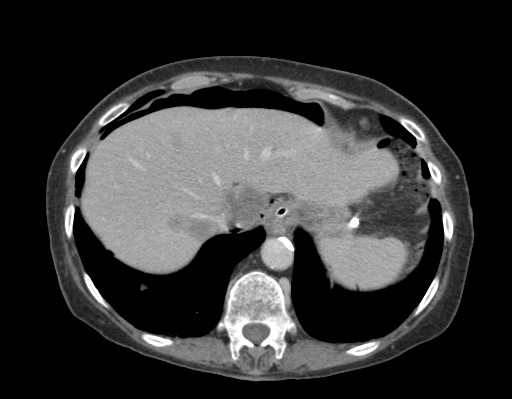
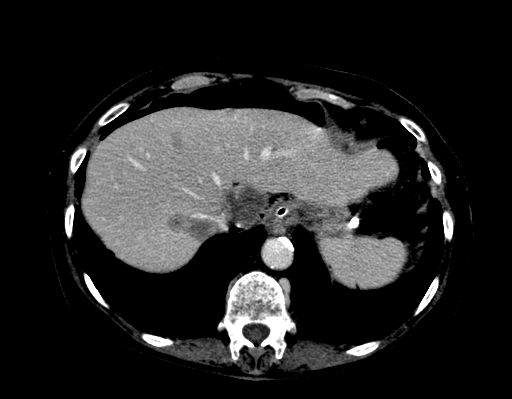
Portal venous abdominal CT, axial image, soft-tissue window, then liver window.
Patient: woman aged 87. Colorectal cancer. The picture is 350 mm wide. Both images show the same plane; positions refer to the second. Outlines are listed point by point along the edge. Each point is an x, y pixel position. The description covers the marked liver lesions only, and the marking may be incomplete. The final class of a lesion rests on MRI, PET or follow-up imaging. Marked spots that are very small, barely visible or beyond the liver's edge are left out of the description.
{"findings": "This slice shows at least three marked liver lesions. (1) 3.2 x 2.8 cm rounded hypoattenuating mass lesion in the liver, subcapsular, outline (246, 186) (255, 188) (267, 195) (268, 204) (254, 223) (249, 227) (242, 227) (241, 225) (238, 225) (230, 220) (228, 215) (225, 213) (224, 202) (227, 199) (228, 194) (232, 191) (237, 191). (2) Hypoattenuating focal lesion, 1.6 x 1.4 cm, about 55 HU, in the liver, outline (194, 219) (207, 221) (210, 224) (208, 234) (200, 240) (191, 235) (188, 231) (189, 223). (3) Round hypoattenuating lesion, 1.1 x 1.0 cm, about 65 HU, in the right hepatic lobe, outline (176, 215) (182, 217) (183, 223) (182, 229) (176, 231) (169, 227) (170, 219).", "appearance": "Lesion 1's attenuation is about 40 HU; the background liver is about 90 HU.", "impression": "Multiple liver lesions, up to 3.2 cm here. All are hypoattenuating to the liver.", "outcome": "On further imaging or long-term follow-up, all of them proved malignant."}